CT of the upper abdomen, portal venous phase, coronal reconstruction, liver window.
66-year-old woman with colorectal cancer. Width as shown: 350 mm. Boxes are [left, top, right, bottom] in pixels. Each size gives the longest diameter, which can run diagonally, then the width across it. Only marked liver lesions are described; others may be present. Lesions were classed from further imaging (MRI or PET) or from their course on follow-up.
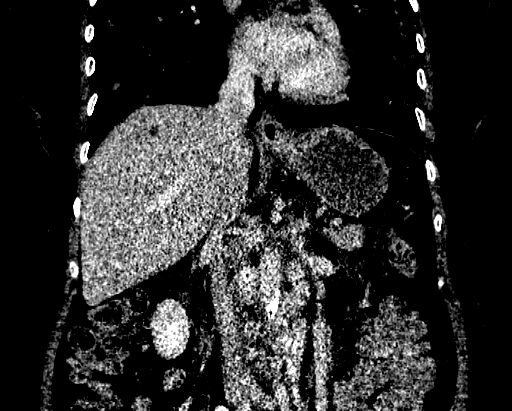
There is a hypoattenuating lesion in the right liver lobe, measuring about 0.8 x 0.6 cm. It is under 1 cm, too small to characterize on CT. It lies within [148, 127, 158, 135]. On further imaging or long-term follow-up, it proved benign.